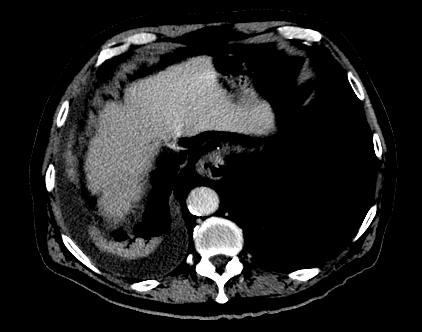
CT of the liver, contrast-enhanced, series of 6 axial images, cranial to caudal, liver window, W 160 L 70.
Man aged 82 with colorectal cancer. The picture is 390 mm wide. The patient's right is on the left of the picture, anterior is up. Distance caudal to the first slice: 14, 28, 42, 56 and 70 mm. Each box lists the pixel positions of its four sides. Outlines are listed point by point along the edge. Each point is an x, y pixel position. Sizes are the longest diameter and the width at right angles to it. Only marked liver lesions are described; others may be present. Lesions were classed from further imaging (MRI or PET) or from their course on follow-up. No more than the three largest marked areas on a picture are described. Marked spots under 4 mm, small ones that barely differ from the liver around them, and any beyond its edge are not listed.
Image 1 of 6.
No focal liver lesion is marked on this slice. Liver attenuation is about 85 HU.
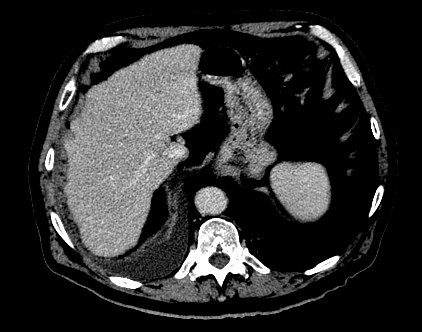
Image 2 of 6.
No liver lesion was outlined on this slice. The liver measures about 85 HU.
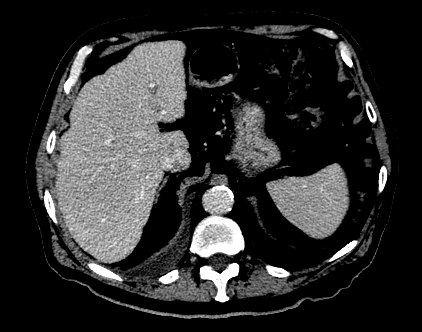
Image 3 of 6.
No liver lesion was outlined on this slice. Liver attenuation is about 90 HU.
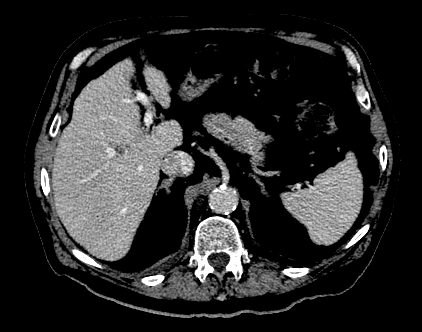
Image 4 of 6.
No focal liver lesion is marked on this slice. The liver measures about 90 HU.
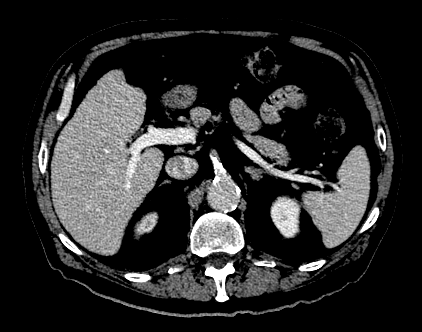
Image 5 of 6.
No liver lesion was outlined on this slice. Liver attenuation is about 90 HU.
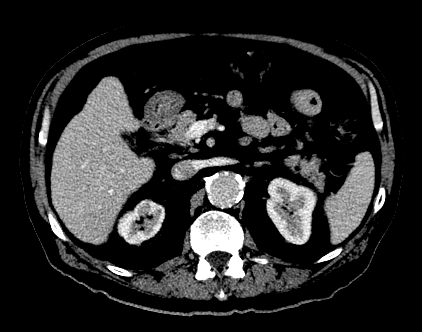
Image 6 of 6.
No liver lesion is outlined on this slice. The liver measures about 90 HU.
Impression: No liver lesion was marked on any slice.